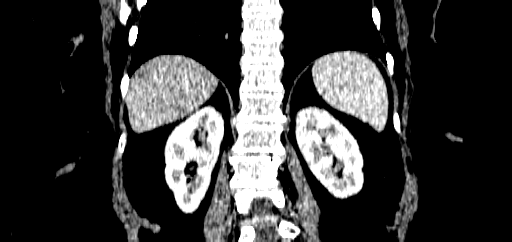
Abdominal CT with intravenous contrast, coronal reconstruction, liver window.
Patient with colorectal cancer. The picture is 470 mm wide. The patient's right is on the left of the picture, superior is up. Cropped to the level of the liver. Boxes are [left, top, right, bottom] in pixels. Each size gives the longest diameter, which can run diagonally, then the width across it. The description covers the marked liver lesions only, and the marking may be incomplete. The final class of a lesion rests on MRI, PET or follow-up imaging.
Hypoattenuating lesion in the right lobe, about 7 by 4 mm. Its bounding box is [138, 74, 144, 77]. It proved to be benign.